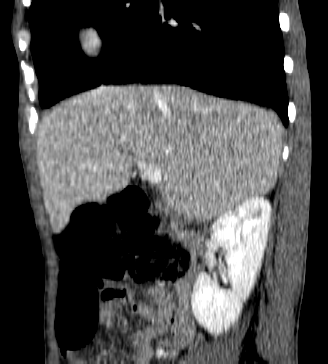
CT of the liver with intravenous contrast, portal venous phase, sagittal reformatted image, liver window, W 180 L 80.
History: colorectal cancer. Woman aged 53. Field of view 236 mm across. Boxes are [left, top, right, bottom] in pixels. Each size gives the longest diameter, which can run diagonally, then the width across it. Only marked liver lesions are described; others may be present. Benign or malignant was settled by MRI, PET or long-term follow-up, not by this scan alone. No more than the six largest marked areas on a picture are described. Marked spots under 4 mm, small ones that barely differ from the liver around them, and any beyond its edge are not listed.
No focal liver lesion is marked on this plane.